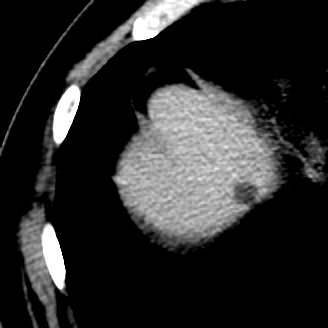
CT of the liver, zoomed axial slice through the superior part of the liver, liver window.
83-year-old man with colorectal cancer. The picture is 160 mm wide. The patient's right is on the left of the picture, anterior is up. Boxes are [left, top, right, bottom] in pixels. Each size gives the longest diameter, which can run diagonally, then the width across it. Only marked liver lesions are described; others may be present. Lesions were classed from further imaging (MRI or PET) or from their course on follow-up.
Description: There is a hypoattenuating focal lesion in the right liver lobe, measuring about 0.9 cm. It is under 1 cm, too small to characterize on CT. Position: [236, 184, 253, 199].
Conclusion: Hypoattenuating focal lesion of 0.9 cm in the right liver lobe.
Outcome: On further imaging or long-term follow-up, it proved benign.